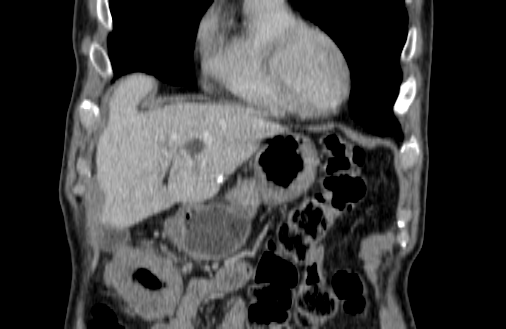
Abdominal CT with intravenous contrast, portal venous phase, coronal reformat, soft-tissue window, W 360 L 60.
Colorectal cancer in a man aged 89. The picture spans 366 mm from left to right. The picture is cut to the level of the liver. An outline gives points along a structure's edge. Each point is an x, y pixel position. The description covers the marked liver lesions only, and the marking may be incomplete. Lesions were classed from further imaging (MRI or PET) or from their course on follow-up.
A hypoattenuating lesion is seen in the left liver lobe; it measures about 15 by 12 mm on this plane. It measures about 20 HU relative to about 110 HU in the background liver. Its outline runs through (192, 136) (200, 136) (204, 141) (203, 148) (201, 148) (200, 151) (194, 151) (193, 154) (191, 154) (191, 152) (188, 151) (185, 146) (185, 141) (187, 141) (188, 138) (191, 138). It proved benign.